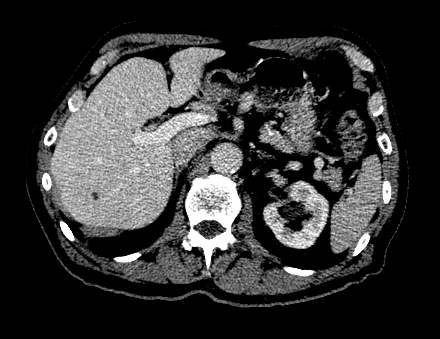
Portal venous CT of the liver, axial slice, liver window.
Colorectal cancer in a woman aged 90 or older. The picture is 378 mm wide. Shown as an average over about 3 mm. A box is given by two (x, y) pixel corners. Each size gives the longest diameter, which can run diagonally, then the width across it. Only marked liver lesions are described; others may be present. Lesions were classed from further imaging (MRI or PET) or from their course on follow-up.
- Findings: A hypoattenuating lesion is seen in the right lobe; it measures about 9 by 5 mm on this slice.
- Appearance: It is too small to characterize.
- Position: (92, 191)-(98, 199).
- Impression: Hypoattenuating lesion in the right lobe, 9 mm on this slice.
- Outcome: MRI, PET or follow-up imaging showed it to be benign.